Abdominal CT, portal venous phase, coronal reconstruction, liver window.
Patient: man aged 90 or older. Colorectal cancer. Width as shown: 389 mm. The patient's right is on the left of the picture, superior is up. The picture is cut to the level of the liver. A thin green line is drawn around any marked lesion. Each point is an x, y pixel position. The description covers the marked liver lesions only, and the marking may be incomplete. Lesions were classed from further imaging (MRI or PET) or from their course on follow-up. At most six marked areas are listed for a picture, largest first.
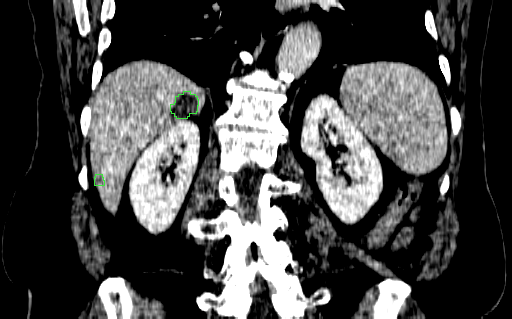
Description: Two marked liver lesions are seen on this plane. (1) 22 x 17 mm markedly hypoattenuating lesion in the right hepatic lobe, at (185, 104). (2) 7 x 5 mm hypoattenuating focal lesion in the right liver lobe, subcapsular, at (98, 181). Lesion 2 is under 1 cm, too small to characterize on CT. Lesion 1's attenuation is about 20 HU; the background liver is about 90 HU. Its margin is well defined.
Impression: Two liver lesions in the right lobe, the larger 22 mm on this plane.
Outcome: MRI, PET or follow-up imaging showed both to be benign.